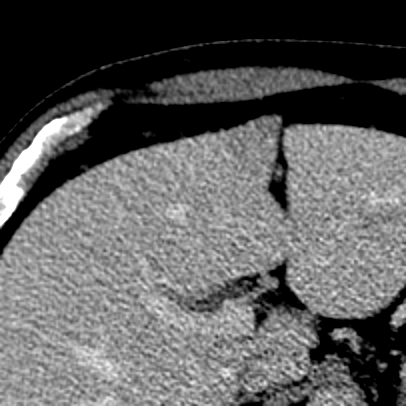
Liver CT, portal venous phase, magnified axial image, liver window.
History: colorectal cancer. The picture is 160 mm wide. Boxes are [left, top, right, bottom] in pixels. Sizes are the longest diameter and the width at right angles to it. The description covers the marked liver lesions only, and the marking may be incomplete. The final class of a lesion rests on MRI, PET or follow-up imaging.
- Findings: A mildly hypoattenuating lesion is seen in the left hepatic lobe, subcapsular; it measures about 2.1 x 1.9 cm on this slice.
- Appearance: Its attenuation is about 85 HU; the background liver is about 95 HU.
- Position: It lies within [228, 122, 277, 173].
- Impression: Mildly hypoattenuating lesion in the left hepatic lobe, 2.1 cm on this slice.
- Outcome: It proved benign.